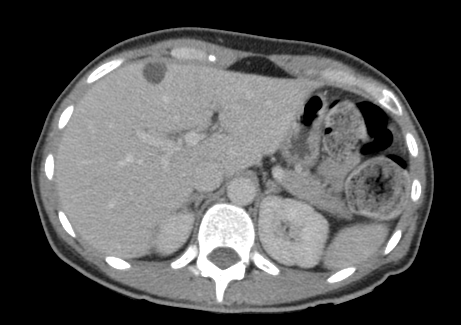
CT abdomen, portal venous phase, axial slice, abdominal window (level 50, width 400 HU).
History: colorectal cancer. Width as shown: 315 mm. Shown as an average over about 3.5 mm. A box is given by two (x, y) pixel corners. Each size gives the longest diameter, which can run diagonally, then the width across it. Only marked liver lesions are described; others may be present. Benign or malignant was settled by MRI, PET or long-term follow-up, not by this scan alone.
Description: There is a rounded markedly hypoattenuating lesion in the liver, measuring about 18 x 16 mm. It measures about 15 HU relative to about 105 HU in the background liver. It is well defined. Its bounding box is (141, 61)-(168, 84).
Summary: Rounded markedly hypoattenuating lesion of 18 mm in the liver.
Outcome: MRI, PET or follow-up imaging showed it to be benign.